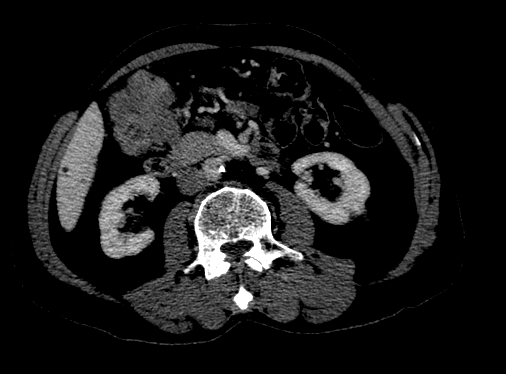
Liver CT with intravenous contrast, portal venous phase, axial slice through the inferior liver, liver window.
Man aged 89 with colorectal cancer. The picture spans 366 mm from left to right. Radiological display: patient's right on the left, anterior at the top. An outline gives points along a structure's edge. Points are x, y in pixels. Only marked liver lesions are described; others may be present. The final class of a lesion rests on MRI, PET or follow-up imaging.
Description: This slice shows a hypoattenuating lesion of about 7 mm in the right hepatic lobe, in its inferior part. It is under 1 cm, too small to characterize on CT. Its edge follows (64, 166) (69, 168) (69, 172) (67, 174) (64, 174) (62, 172) (62, 167).
Summary: Hypoattenuating lesion in the right hepatic lobe, up to 7 mm here.
Outcome: It was classed as benign on MRI, PET or follow-up.